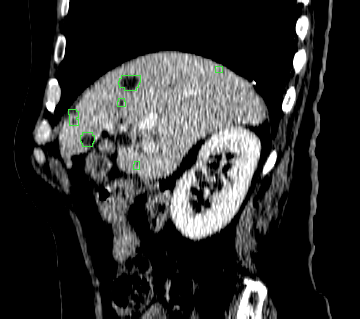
CT abdomen, portal venous phase, sagittal reformatted image, liver window, W 150 L 70.
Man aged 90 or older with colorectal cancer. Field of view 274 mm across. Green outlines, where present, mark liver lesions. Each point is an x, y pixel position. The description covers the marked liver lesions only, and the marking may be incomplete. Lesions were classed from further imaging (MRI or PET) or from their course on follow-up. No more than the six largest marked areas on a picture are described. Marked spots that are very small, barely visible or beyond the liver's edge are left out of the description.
Findings: At least five marked liver lesions are seen on this plane. (1) Markedly hypoattenuating focal lesion, 16 x 11 mm, in the right liver lobe, at (129, 82). (2) 9 mm hypoattenuating lesion in the liver, at (87, 139). (3) 6 x 4 mm hypoattenuating focal lesion in the liver, at (73, 121). (4) Hypoattenuating lesion, 6 x 4 mm, in the liver, at (73, 113). (5) 4 mm hypoattenuating lesion in the liver, at (121, 101). Lesions 2, 3, 4 and 5 are too small to characterize on this CT alone. Lesion 1's attenuation is about 5 HU; the background liver is about 85 HU. It is well defined.
Impression: Multiple liver lesions, up to 16 mm here. All are hypoattenuating to the liver.
Outcome: All of them were classed as benign on MRI, PET or follow-up.